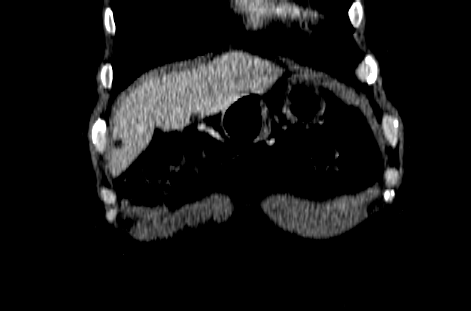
CT of the upper abdomen with intravenous contrast, portal venous phase, coronal reformatted image, liver window.
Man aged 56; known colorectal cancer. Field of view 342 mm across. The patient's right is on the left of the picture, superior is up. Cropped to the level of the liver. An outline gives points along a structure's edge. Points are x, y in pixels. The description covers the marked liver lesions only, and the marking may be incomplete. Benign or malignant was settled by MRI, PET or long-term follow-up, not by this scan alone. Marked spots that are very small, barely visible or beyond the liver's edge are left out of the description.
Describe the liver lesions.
Hypoattenuating lesion in the right liver lobe, about 9 mm.
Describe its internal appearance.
It is too small to characterize.
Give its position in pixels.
Its outline runs through 113,138 122,138 121,148 113,148.
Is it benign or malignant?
It was classed as benign on MRI, PET or follow-up.